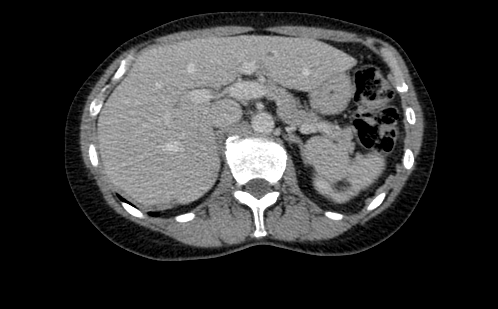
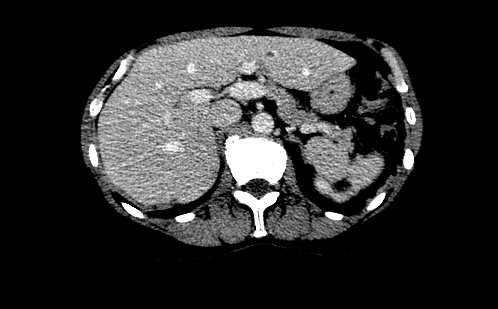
Portal venous abdominal CT, transverse slice through the mid liver, soft-tissue window, then liver window.
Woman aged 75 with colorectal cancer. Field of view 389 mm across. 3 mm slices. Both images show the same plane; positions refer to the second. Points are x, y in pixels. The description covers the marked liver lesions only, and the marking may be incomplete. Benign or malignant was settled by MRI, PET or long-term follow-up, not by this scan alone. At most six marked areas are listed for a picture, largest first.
Liver: Two focal liver lesions are marked on this slice. (1) Hypoattenuating lesion, 0.7 x 0.4 cm, in the right lobe, posteriorly, subcapsular, at (174, 201). (2) Hypoattenuating lesion, 0.7 x 0.4 cm, in the left hepatic lobe, at (269, 54). They are too small to characterize on this CT alone.
Summary: Two liver lesions, one in each lobe, the larger 0.7 cm on this slice.
Outcome: MRI, PET or follow-up imaging showed both to be benign.